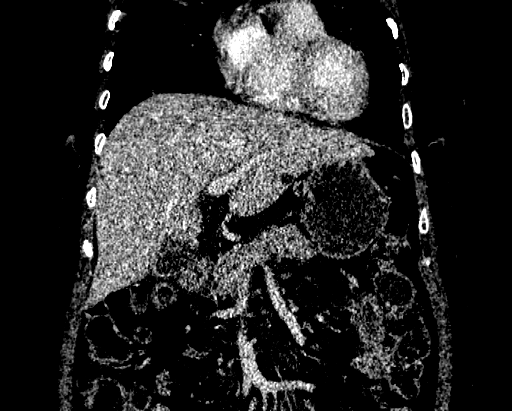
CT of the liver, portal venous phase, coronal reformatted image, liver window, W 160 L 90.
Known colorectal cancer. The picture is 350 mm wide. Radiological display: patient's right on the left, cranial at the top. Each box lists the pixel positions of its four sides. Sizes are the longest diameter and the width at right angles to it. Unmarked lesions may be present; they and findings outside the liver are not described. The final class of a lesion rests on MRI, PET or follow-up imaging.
- Findings: There is a hypoattenuating focal lesion in the left liver lobe, measuring about 10 by 7 mm.
- Position: left=280, top=174, right=293, bottom=183.
- Impression: Hypoattenuating focal lesion in the left liver lobe, up to 10 mm here.
- Outcome: It was classed as benign on MRI, PET or follow-up.